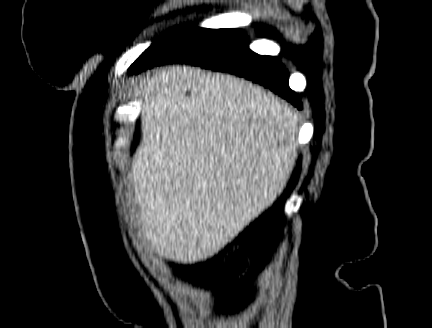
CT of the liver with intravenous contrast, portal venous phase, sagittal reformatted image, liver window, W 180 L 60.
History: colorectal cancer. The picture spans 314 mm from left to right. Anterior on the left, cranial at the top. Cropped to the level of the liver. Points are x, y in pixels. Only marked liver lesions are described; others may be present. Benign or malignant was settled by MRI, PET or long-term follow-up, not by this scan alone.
- Findings: Hypoattenuating lesion in the right lobe, about 7 x 5 mm.
- Appearance: It is too small to characterize.
- Position: (186, 93).
- Impression: Hypoattenuating lesion of 7 mm in the right lobe.
- Outcome: MRI, PET or follow-up imaging showed it to be benign.